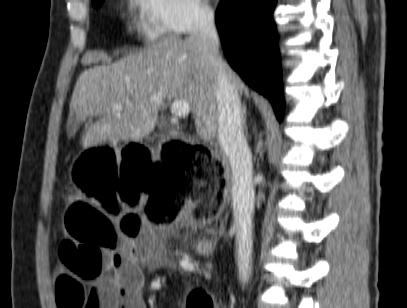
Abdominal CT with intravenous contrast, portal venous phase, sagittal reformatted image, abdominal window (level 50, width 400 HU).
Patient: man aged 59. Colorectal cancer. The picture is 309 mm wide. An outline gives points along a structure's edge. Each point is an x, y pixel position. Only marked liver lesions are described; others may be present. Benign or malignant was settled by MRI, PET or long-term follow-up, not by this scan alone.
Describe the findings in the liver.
A markedly hypoattenuating focal lesion is seen in the left liver lobe, subcapsular; it measures about 18 by 9 mm on this plane.
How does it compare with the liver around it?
It measures about 10 HU relative to about 60 HU in the adjacent liver.
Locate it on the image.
Outline: (70, 111) (74, 111) (74, 117) (77, 121) (80, 122) (79, 125) (75, 126) (75, 131) (73, 131) (72, 133) (68, 133) (68, 128) (66, 127) (68, 126) (68, 116).
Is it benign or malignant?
It was classed as benign on MRI, PET or follow-up.